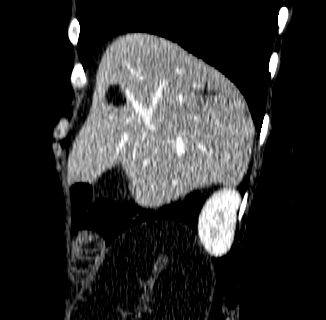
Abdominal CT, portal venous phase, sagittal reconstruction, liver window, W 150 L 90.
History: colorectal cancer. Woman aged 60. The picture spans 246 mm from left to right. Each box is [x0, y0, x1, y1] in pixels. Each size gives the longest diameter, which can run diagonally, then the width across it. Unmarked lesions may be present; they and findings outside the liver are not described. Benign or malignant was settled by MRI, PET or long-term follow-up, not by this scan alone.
FINDINGS: Two marked liver lesions are seen on this plane. (1) Hypoattenuating lesion, 20 x 16 mm, in the right lobe, anteriorly, within [105, 82, 126, 105]. (2) 6 x 4 mm hypoattenuating lesion in the right liver lobe, posteriorly, subcapsular, within [242, 111, 249, 115]. Lesion 2 is too small to characterize. Lesion 1's attenuation is about 15 HU; the background liver is about 105 HU. Its margin is well defined.
Impression: Two liver lesions in the right lobe, the larger 20 mm on this plane.
Outcome: Malignant: lesion 2. Benign: lesion 1.